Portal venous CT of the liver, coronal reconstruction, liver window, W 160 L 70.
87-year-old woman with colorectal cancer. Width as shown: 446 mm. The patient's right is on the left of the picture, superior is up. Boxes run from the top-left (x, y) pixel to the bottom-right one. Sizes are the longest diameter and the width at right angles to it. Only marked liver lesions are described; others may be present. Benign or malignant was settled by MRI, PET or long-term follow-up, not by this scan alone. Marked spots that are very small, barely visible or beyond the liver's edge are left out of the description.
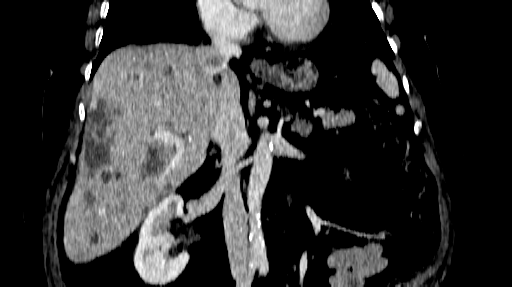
Liver: At least six marked liver lesions are seen on this plane. (1) Irregularly shaped hypoattenuating lesion, 7.2 x 3.6 cm, in the right lobe, within (84, 99) to (121, 180). (2) 3.3 x 2.1 cm oval hypoattenuating mass in the right lobe, about 45 HU, within (141, 142) to (163, 176). (3) 1.3 x 1.1 cm rounded hypoattenuating lesion in the right hepatic lobe, about 45 HU, within (85, 191) to (97, 203). (4) 1.0 x 0.8 cm hypoattenuating focal lesion in the right liver lobe, within (91, 232) to (100, 242). (5) 1.1 x 0.7 cm ovoid markedly hypoattenuating lesion in the liver, about 20 HU, within (214, 73) to (221, 84). (6) Hypoattenuating lesion, 0.8 x 0.6 cm, in the right liver lobe, with the plane passing through its anterior margin, within (165, 67) to (172, 72). Lesion 1 measures about 40 HU relative to about 80 HU in the background liver.
Conclusion: Multiple liver lesions, up to 7.2 cm here. All are hypoattenuating to the liver.
Final classification: Malignant: lesions 1, 2, 3, 4 and 6. Benign: lesion 5.